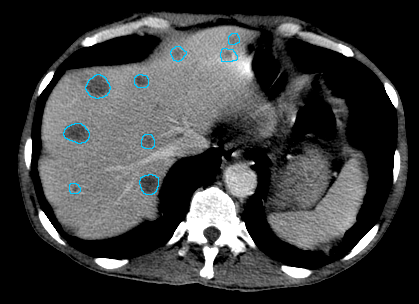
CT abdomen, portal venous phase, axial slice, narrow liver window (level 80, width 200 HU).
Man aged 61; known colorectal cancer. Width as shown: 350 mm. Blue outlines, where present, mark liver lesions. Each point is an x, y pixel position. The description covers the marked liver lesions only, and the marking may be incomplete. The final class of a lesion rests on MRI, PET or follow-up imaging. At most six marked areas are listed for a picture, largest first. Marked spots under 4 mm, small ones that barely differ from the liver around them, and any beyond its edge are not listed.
- Findings: At least eight marked liver lesions are seen on this slice. (1) 19 x 18 mm rounded hypoattenuating focal lesion in the right lobe, at (97, 87). (2) 20 x 15 mm hypoattenuating lesion in the right liver lobe, about 40 HU, at (77, 132). (3) Rounded hypoattenuating focal lesion, 16 x 15 mm, about 30 HU, in the right liver lobe, at (149, 184). (4) Round hypoattenuating lesion, 11 x 11 mm, about 70 HU, in the left hepatic lobe, at (177, 53). (5) 12 x 10 mm round hypoattenuating focal lesion in the liver, about 55 HU, with the slice passing through its superior margin, at (147, 142). (6) 11 x 8 mm hypoattenuating focal lesion in the left lobe, about 80 HU, at (227, 55).
- Appearance: Lesion 1 measures about 45 HU relative to about 90 HU in the background liver.
- Impression: Multiple liver lesions in both lobes, up to 20 mm here. All are hypoattenuating to the liver.
- Outcome: All of them were malignant.